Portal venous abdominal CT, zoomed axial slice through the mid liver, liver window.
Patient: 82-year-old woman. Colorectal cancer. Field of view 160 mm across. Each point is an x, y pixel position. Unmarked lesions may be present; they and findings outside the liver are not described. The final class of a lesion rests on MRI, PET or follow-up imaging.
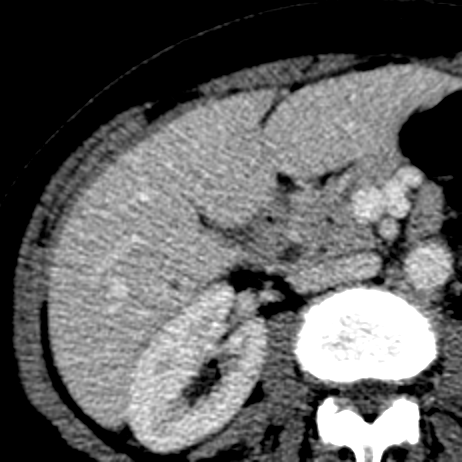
Description: There is a hypoattenuating focal lesion in the right hepatic lobe, measuring about 0.8 x 0.5 cm. It is too small to characterize. Location on the image: (175, 285).
Summary: Hypoattenuating focal lesion of 0.8 cm in the right hepatic lobe.
Outcome: MRI, PET or follow-up imaging showed it to be benign.